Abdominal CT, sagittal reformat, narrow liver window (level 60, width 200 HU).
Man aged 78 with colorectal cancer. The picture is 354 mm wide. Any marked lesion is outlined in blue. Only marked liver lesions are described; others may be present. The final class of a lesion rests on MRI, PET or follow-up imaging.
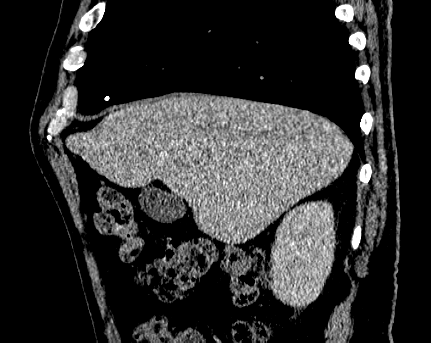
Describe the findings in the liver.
No liver lesion is outlined on this plane.